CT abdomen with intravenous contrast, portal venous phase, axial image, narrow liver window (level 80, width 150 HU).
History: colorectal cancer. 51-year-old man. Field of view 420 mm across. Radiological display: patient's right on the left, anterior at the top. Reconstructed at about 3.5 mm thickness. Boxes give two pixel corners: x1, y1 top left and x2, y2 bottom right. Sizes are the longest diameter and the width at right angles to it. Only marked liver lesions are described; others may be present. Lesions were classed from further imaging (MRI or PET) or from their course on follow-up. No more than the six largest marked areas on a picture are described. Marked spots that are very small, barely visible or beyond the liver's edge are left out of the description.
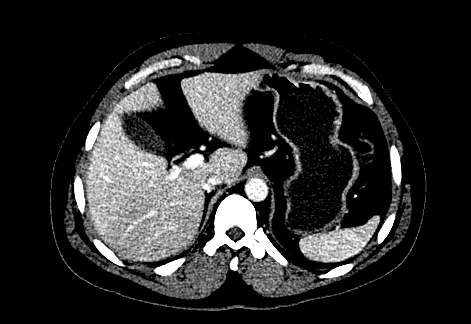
Liver: No liver lesion was outlined on this slice.